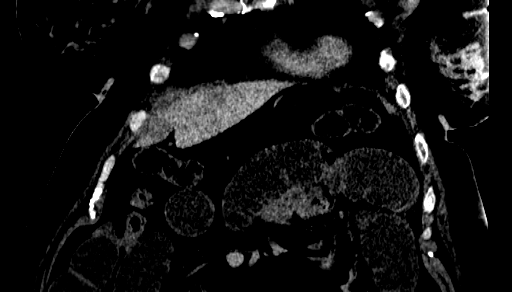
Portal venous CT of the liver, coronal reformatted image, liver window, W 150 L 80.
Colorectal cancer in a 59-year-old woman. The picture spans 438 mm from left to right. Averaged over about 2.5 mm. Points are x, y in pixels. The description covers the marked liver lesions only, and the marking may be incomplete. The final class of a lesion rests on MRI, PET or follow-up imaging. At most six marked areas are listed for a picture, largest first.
FINDINGS: Two focal liver lesions are marked on this plane. (1) Ovoid mildly hypoattenuating focal lesion, 19 x 14 mm, in the liver, subcapsular, at (163, 128). (2) Round hypoattenuating focal lesion, 13 x 12 mm, about 55 HU, in the liver, at (217, 96). Lesion 1 measures about 55 HU relative to about 70 HU in the adjacent liver.
IMPRESSION: Two liver lesions, the larger 19 mm on this plane.
Outcome: Malignant: lesion 1. Benign: lesion 2. MRI, PET or follow-up imaging settled this, not this scan alone.